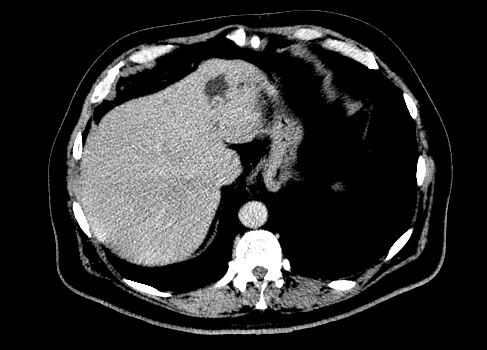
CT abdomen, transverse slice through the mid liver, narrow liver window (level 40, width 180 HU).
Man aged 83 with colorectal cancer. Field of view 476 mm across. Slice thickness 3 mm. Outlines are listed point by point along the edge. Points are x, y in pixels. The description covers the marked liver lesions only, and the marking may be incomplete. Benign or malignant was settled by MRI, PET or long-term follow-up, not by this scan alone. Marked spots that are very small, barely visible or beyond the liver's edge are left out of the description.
At least two marked liver lesions are seen on this slice. (1) Markedly hypoattenuating focal lesion, 3.3 x 2.5 cm, in the liver, outline (219, 74) (226, 75) (223, 78) (228, 82) (227, 84) (230, 87) (227, 90) (223, 91) (225, 92) (224, 94) (225, 98) (220, 97) (217, 95) (215, 97) (214, 96) (209, 103) (207, 101) (208, 98) (204, 95) (203, 92) (204, 85) (211, 76) (213, 78). (2) Hypoattenuating focal lesion, 1.0 x 0.6 cm, in the left lobe, outline (241, 82) (244, 84) (237, 89) (236, 88) (237, 83). Lesion 1's attenuation is about 5 HU; the background liver is about 70 HU. Its margin is well defined. Both proved to be benign.